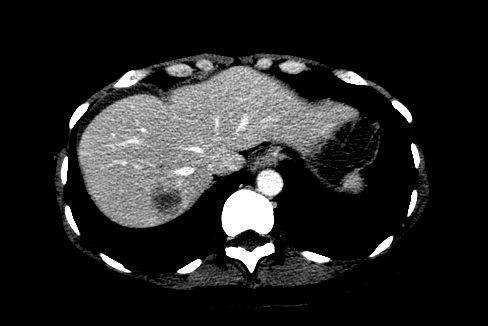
Portal venous CT of the liver, axial, coronal and sagittal views through a lesion, liver window.
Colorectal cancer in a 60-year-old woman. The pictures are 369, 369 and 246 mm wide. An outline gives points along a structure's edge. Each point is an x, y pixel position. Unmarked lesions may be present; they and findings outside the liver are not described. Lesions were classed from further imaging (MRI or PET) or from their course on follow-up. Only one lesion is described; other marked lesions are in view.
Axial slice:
There is a hypoattenuating focal lesion in the right liver lobe, measuring about 24 by 20 mm. It has about 45 HU lower attenuation than the background liver (55 versus 100 HU). Its edge follows 157,188 178,192 182,198 181,205 176,210 168,214 159,212 153,206 152,201 152,195.
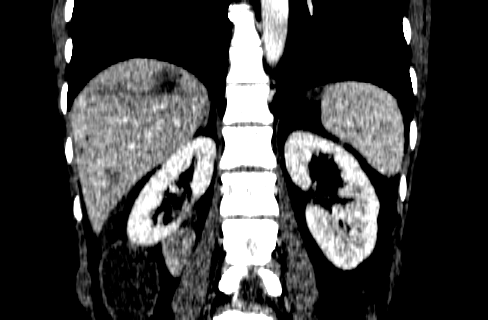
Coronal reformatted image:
25 by 25 mm. Its outline runs through 161,64 172,64 173,66 176,66 177,69 182,71 182,78 179,82 177,92 167,92 166,94 157,94 156,92 154,92 152,86 152,77 154,71 156,71.
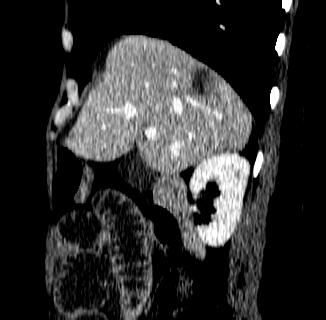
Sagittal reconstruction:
24 by 19 mm. Its edge follows 196,64 205,64 211,71 213,71 213,86 211,87 210,92 208,92 207,94 197,94 196,92 194,92 190,84 190,71.
IMPRESSION: The lesion has a longest axial diameter of 24 mm over all slices and a craniocaudal extent of 24 mm; its volume is about 5.5 mL.
Final classification: Malignant lesion.